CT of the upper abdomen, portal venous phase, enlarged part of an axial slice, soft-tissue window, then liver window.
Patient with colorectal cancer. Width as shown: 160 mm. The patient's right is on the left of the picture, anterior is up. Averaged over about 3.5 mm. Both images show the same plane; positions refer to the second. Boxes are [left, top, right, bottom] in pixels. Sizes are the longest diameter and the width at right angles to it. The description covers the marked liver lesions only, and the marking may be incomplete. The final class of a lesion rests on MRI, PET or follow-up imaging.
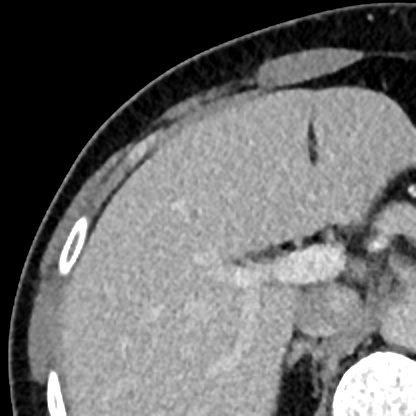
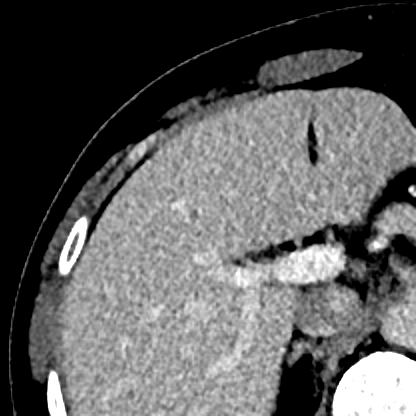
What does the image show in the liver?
There is a hypoattenuating focal lesion in the right lobe, measuring about 6 x 3 mm.
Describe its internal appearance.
It is too small to characterize on this CT alone.
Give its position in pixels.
Location on the image: [188, 208, 199, 219].
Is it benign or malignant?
It was classed as benign on MRI, PET or follow-up.